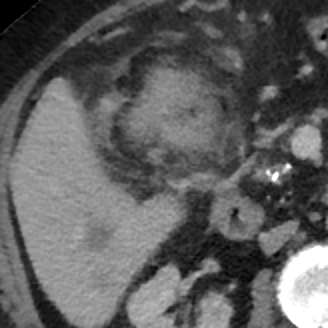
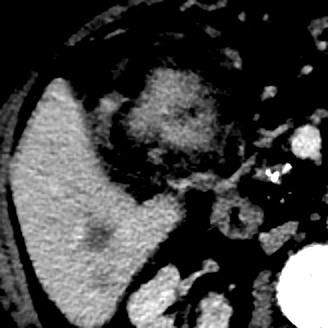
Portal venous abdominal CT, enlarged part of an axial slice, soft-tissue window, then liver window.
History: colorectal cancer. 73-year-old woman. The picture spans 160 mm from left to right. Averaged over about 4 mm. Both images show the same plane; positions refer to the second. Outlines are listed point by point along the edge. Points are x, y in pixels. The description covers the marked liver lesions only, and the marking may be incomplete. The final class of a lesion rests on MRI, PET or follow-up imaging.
Description: Two marked liver lesions are seen on this slice. (1) 19 by 16 mm hypoattenuating lesion in the right lobe, outline 98,218 105,218 109,225 115,228 115,237 105,253 82,251 80,249 82,232 90,222 102,221. (2) Hypoattenuating focal lesion, 11 by 10 mm, about 65 HU, in the right hepatic lobe, outline 98,272 107,272 107,281 111,285 107,289 94,291 91,287 88,287 88,278 95,276. Lesion 1's attenuation is about 40 HU; the background liver is about 85 HU.
Impression: Two liver lesions in the right lobe, the larger 19 mm on this slice.
Outcome: On further imaging or long-term follow-up, both proved benign.